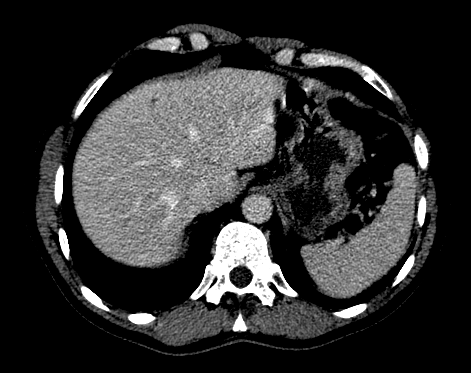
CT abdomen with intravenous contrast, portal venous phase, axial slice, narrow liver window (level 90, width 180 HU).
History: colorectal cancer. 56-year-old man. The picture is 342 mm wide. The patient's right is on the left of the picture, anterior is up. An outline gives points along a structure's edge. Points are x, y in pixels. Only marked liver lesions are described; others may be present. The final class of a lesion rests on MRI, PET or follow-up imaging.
- Findings: This slice shows a hypoattenuating lesion of about 0.6 x 0.4 cm in the liver.
- Appearance: It is too small to characterize on this CT alone.
- Position: 153,97 159,99 155,102 152,102 151,98.
- Impression: Hypoattenuating lesion in the liver, up to 0.6 cm here.
- Outcome: MRI, PET or follow-up imaging showed it to be benign.